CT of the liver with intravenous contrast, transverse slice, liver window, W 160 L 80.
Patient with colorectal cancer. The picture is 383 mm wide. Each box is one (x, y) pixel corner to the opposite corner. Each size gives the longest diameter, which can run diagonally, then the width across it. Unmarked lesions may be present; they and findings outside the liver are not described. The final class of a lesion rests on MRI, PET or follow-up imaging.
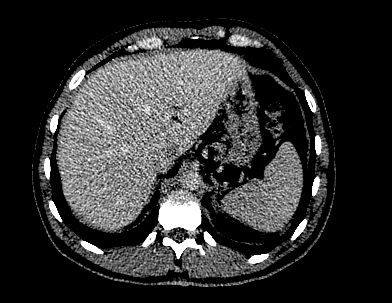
This slice shows a round hypoattenuating focal lesion of about 1.6 x 1.3 cm in the liver. It measures about 65 HU relative to about 85 HU in the background liver. Position: (167, 142) to (181, 155). It was classed as malignant on MRI, PET or follow-up.